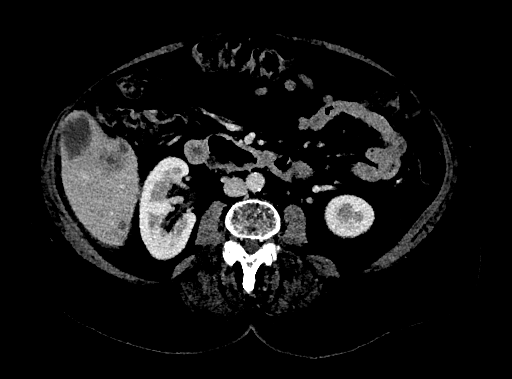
CT abdomen with intravenous contrast, portal venous phase, axial, coronal and sagittal views through a lesion, liver window.
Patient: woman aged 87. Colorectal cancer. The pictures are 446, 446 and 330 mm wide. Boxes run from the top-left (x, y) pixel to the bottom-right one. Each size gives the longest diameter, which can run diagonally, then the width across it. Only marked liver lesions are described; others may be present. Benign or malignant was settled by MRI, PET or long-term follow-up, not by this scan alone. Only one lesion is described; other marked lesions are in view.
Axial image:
There is a hypoattenuating lesion in the right lobe, measuring about 41 by 28 mm. It has about 50 HU lower attenuation than the background liver (25 versus 75 HU). Its bounding box is (62, 115) to (92, 158).
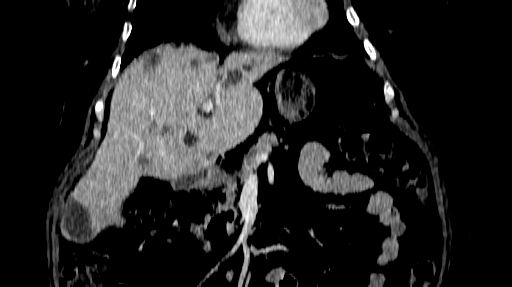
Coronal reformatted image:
44 by 29 mm. Position: (61, 195) to (94, 242).
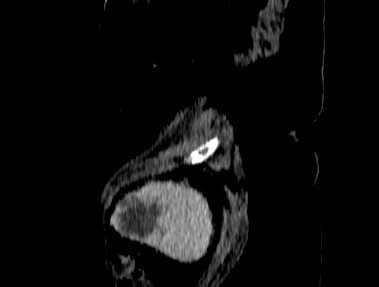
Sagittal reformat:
47 by 46 mm. Location on the image: (114, 195) to (161, 245).
Conclusion: Over all its slices, the lesion spans 32 mm transverse, 44 mm anteroposterior and 44 mm craniocaudal, volume about 23 mL.
Final classification: It proved malignant.